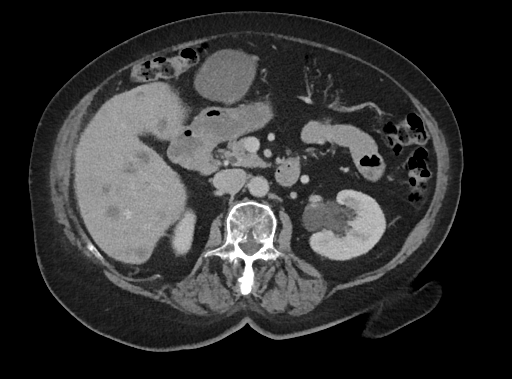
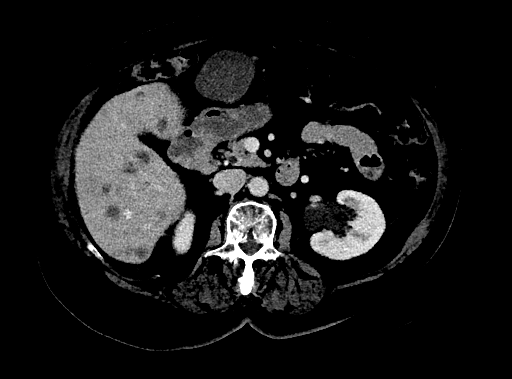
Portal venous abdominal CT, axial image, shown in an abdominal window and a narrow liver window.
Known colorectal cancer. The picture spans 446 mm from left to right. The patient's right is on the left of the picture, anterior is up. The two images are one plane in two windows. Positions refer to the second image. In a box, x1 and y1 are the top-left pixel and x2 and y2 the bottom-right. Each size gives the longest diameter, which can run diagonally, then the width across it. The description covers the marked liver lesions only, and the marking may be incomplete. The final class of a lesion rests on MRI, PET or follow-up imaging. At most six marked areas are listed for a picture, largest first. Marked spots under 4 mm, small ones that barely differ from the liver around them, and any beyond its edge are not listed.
At least eight marked liver lesions are seen on this slice. (1) Hypoattenuating lesion, 60 x 46 mm, in the left liver lobe, extending to the liver capsule, within x1=194 y1=51 x2=257 y2=103. (2) 14 x 13 mm rounded hypoattenuating focal lesion in the right liver lobe, about 35 HU, within x1=136 y1=151 x2=151 y2=165. (3) 15 x 10 mm ovoid hypoattenuating focal lesion in the right lobe, about 45 HU, within x1=131 y1=247 x2=148 y2=258. (4) 13 x 11 mm hypoattenuating lesion in the right lobe, about 40 HU, within x1=107 y1=206 x2=119 y2=219. (5) Ovoid hypoattenuating lesion, 12 x 9 mm, about 40 HU, in the liver, within x1=157 y1=119 x2=167 y2=132. (6) Hypoattenuating focal lesion, 8 mm, in the right liver lobe, within x1=126 y1=164 x2=135 y2=173. Lesion 1 measures about 20 HU relative to about 80 HU in the background liver. On further imaging or long-term follow-up, all of them proved malignant.